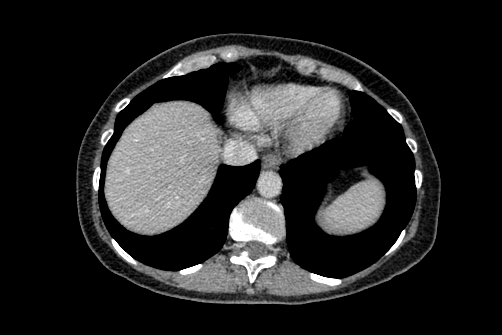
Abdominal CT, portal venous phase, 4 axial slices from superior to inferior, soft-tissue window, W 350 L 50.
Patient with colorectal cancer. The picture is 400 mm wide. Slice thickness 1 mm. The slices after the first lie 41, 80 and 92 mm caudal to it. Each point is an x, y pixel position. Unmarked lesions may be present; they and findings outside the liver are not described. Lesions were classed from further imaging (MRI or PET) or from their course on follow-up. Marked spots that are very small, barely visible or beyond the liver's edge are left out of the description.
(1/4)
No liver lesion was outlined on this slice. The liver measures about 100 HU.
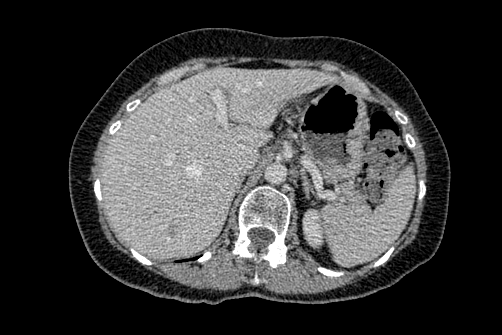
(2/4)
There is a hypoattenuating focal lesion in the right hepatic lobe, posteriorly, measuring about 13 by 10 mm. Its attenuation is about 75 HU; the background liver is about 105 HU. Position: (172, 231).
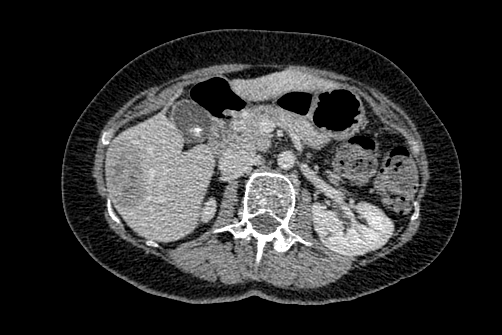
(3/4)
This slice shows an oval hypoattenuating mass of about 54 by 34 mm in the right hepatic lobe. It has about 35 HU lower attenuation than the background liver (75 versus 110 HU).
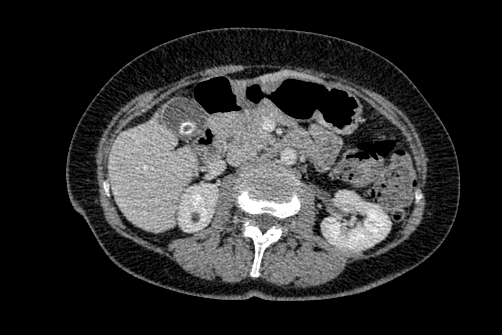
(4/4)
There is an oval mildly hypoattenuating focal lesion in the right hepatic lobe, inferiorly, measuring about 14 by 9 mm. This is a slice through the inferior margin of the lesion. It has about 10 HU lower attenuation than the background liver (95 versus 105 HU). It lies at (122, 167).
Summary: Two liver lesions are marked in the scan in the right lobe. The larger has a longest axial diameter of 54 mm over all slices and a craniocaudal extent of 49 mm; its volume is about 41 mL.
Outcome: MRI, PET or follow-up imaging showed both to be malignant.